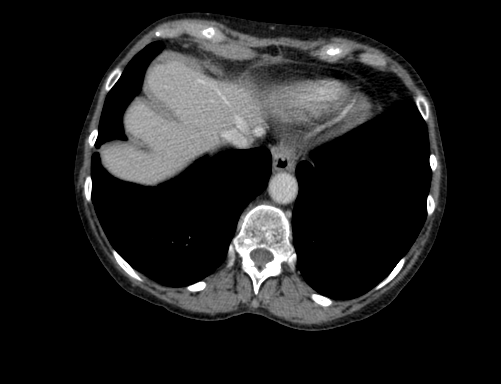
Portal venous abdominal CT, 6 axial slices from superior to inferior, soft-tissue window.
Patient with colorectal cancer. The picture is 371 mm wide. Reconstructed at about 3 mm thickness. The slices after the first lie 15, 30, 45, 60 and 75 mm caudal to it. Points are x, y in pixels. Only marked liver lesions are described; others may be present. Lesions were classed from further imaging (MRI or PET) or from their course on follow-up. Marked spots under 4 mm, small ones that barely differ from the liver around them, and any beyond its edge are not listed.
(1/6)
No focal lesion was marked in the liver shown. The liver measures about 105 HU.
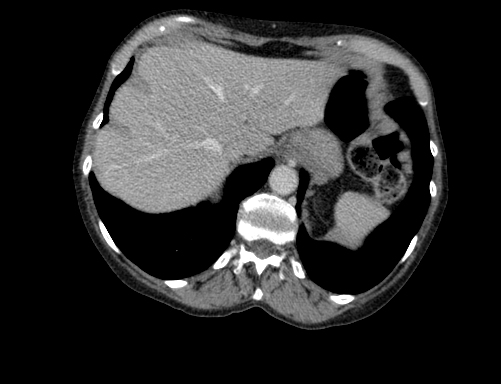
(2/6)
No liver lesion was outlined on this slice. Liver attenuation is about 100 HU.
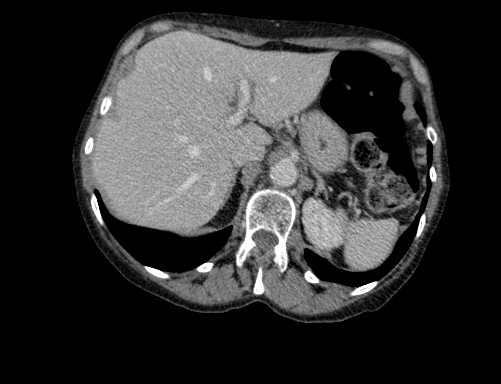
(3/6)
No focal liver lesion is marked on this slice. Liver attenuation is about 105 HU.
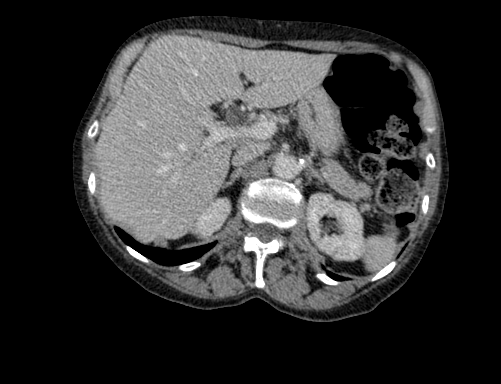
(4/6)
No liver lesion is outlined on this slice. The liver measures about 100 HU.
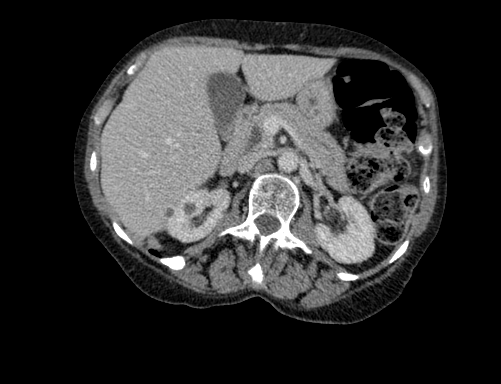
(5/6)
No focal lesion was marked in the liver shown. Liver attenuation is about 105 HU.
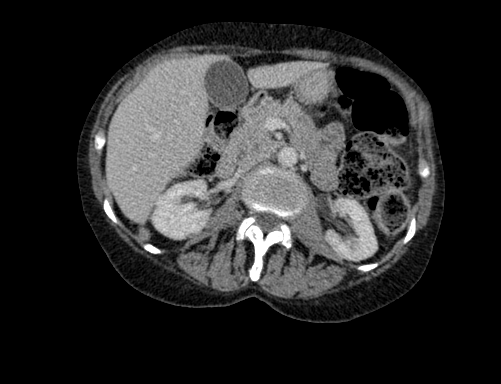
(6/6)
No liver lesion was outlined on this slice. Liver attenuation is about 105 HU.
IMPRESSION: No focal liver lesion is marked in this scan.